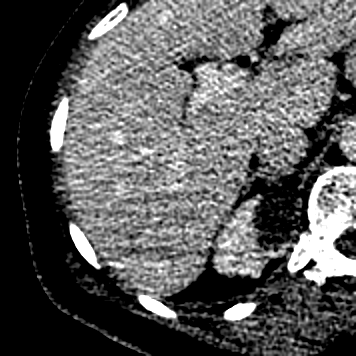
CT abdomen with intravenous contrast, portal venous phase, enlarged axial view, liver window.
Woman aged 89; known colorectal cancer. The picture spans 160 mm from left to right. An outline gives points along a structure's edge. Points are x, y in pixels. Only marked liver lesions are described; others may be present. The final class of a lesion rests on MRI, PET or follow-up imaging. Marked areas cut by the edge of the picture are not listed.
Findings: Hypoattenuating focal lesion in the right lobe, about 8 mm. Outline: (132, 226) (137, 226) (141, 237) (135, 243) (128, 243) (124, 239) (124, 232).
Impression: Hypoattenuating focal lesion in the right lobe, up to 8 mm here.
Final classification: Benign lesion.